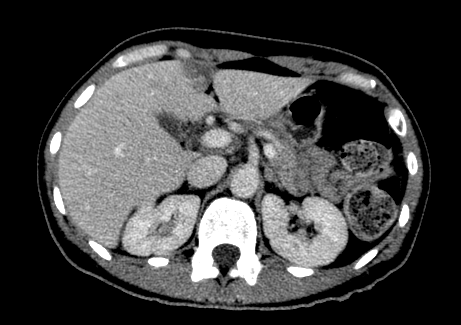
CT of the upper abdomen, portal venous phase, axial, coronal and sagittal views through a lesion, liver window.
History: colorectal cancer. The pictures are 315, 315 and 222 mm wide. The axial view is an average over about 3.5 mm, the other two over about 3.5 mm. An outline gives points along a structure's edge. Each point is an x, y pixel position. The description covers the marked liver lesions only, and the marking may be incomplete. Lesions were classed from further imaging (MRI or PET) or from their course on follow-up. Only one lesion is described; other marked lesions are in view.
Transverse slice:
A heterogeneous lesion is seen in the left liver lobe; it measures about 2.4 x 1.7 cm on this slice. Its attenuation varies from about 45 to 70 HU, relative to about 105 HU in the background liver. Its outline runs through (190, 59) (203, 62) (213, 70) (213, 79) (206, 88) (198, 89) (195, 82) (186, 76) (183, 69) (184, 62).
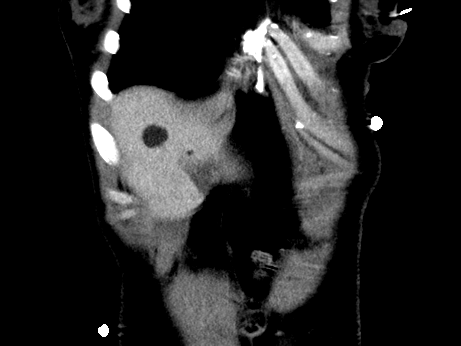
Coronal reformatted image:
2.2 x 1.7 cm. Its edge follows (187, 164) (210, 164) (212, 166) (211, 181) (207, 188) (197, 188) (190, 180) (188, 172) (184, 169) (184, 165).
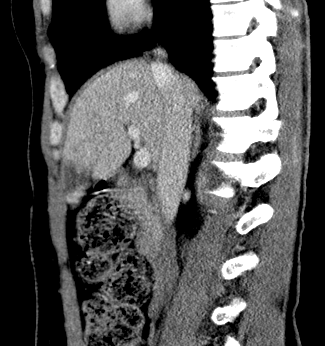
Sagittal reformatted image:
2.0 x 1.7 cm. Its outline runs through (63, 164) (75, 164) (80, 166) (81, 169) (86, 169) (89, 178) (88, 182) (77, 183) (75, 188) (66, 188) (62, 172).
Conclusion: Over all slices, the lesion is 2.3 x 2.3 x 1.8 cm in extent (transverse x anteroposterior x craniocaudal), about 3 mL.
Outcome: MRI, PET or follow-up imaging showed it to be benign.